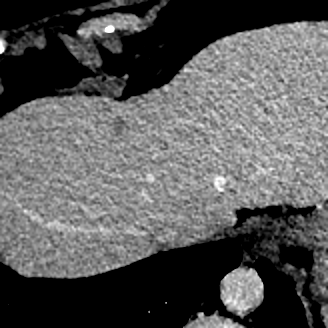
Liver CT, portal venous phase, enlarged axial view through the superior part of the liver, liver window, W 200 L 80.
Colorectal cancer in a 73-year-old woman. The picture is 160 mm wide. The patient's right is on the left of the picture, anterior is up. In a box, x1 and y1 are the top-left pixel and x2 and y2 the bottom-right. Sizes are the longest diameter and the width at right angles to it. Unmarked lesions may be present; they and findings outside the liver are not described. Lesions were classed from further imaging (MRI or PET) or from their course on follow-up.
Hypoattenuating lesion in the liver, about 9 x 6 mm. It is under 1 cm, too small to characterize on CT. Location on the image: x1=114 y1=118 x2=125 y2=135. It was classed as benign on MRI, PET or follow-up.